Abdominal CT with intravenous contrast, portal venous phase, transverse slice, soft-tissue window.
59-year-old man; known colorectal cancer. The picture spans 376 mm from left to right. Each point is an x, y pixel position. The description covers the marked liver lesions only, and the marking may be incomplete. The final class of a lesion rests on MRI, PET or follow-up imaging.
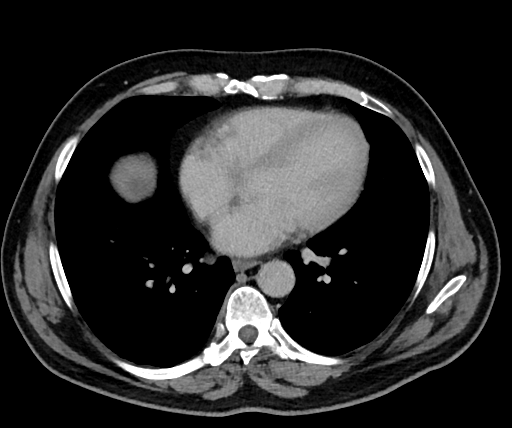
{"findings": "This slice shows a hypoattenuating focal lesion of about 14 by 11 mm in the right liver lobe.", "appearance": "It measures about 25 HU relative to about 50 HU in the adjacent liver.", "position": "(138, 185).", "impression": "Hypoattenuating focal lesion of 14 mm in the right liver lobe.", "outcome": "On further imaging or long-term follow-up, it proved malignant."}